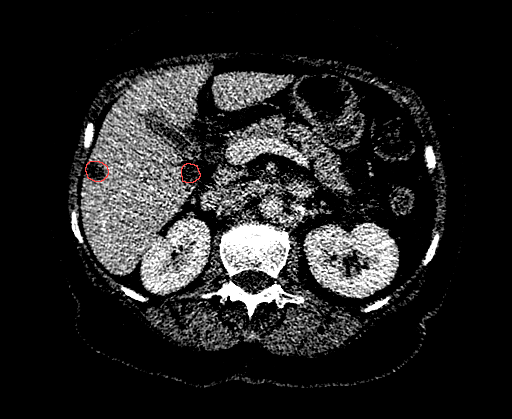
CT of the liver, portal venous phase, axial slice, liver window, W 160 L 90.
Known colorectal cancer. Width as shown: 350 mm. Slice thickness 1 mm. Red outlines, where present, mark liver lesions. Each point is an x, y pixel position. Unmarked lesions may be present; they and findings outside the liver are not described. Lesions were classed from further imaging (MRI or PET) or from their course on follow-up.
Two focal liver lesions are marked on this slice. (1) 15 by 13 mm rounded hypoattenuating lesion in the right lobe, in its inferior part, at (97, 171). (2) 12 by 12 mm round markedly hypoattenuating focal lesion in the liver, subcapsular, at (190, 173). Lesion 1's attenuation is about 10 HU; the background liver is about 100 HU. Its margin is well defined. MRI, PET or follow-up imaging showed both to be benign.